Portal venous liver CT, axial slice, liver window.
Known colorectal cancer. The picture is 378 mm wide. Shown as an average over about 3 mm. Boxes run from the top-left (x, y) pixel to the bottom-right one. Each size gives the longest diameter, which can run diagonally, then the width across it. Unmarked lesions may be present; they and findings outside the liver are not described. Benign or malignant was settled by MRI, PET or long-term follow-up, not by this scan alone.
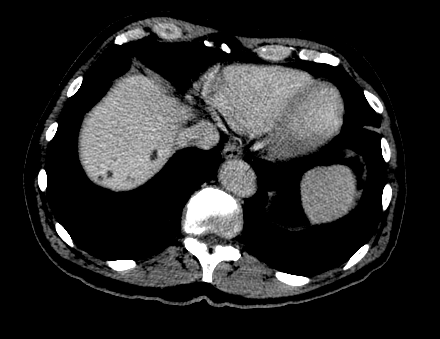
- Findings: This slice shows four marked liver lesions. (1) 1.1 x 0.7 cm ovoid hypoattenuating lesion in the right hepatic lobe, within (150, 150) to (158, 161). (2) Hypoattenuating lesion, 0.7 cm, in the right lobe, within (106, 171) to (113, 177). (3) Hypoattenuating focal lesion, 0.6 cm, in the right hepatic lobe, within (98, 175) to (103, 180). (4) 0.4 cm hypoattenuating lesion in the right lobe, within (128, 176) to (132, 179). Lesions 3 and 4 are too small to characterize.
- Appearance: Lesion 1 has about 75 HU lower attenuation than the background liver (70 versus 145 HU). Its margin is well defined.
- Impression: Four liver lesions in the right lobe, the largest 1.1 cm on this slice. All are hypoattenuating to the liver.
- Outcome: MRI, PET or follow-up imaging showed all of them to be benign.